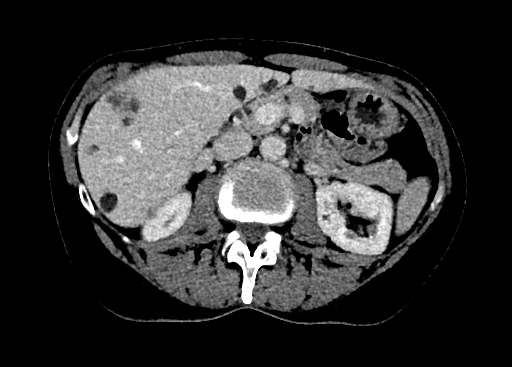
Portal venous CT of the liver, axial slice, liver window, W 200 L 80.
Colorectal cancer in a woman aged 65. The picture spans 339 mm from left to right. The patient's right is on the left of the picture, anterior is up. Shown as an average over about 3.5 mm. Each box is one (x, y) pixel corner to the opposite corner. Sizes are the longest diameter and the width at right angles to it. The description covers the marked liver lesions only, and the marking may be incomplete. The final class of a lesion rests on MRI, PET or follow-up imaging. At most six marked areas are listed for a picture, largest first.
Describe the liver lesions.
Four marked liver lesions are seen on this slice. (1) 11 by 10 mm markedly hypoattenuating lesion in the right liver lobe, posteriorly, within (101, 194) to (115, 209). (2) 10 by 9 mm hypoattenuating focal lesion in the liver, within (233, 85) to (246, 99). (3) 12 by 7 mm oval hypoattenuating lesion in the left liver lobe, within (263, 78) to (278, 91). (4) Hypoattenuating lesion, 8 by 5 mm, in the right liver lobe, within (87, 146) to (97, 155). Lesion 4 is too small to characterize on this CT alone.
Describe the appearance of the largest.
Lesion 1 measures about 10 HU relative to about 110 HU in the background liver. It is well defined.
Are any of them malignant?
All of them proved benign.